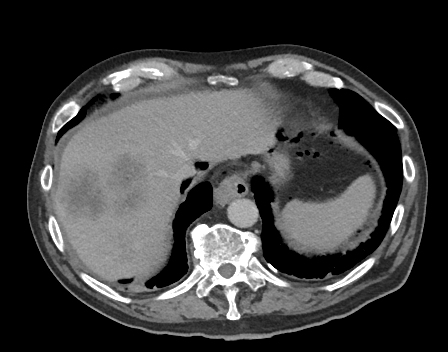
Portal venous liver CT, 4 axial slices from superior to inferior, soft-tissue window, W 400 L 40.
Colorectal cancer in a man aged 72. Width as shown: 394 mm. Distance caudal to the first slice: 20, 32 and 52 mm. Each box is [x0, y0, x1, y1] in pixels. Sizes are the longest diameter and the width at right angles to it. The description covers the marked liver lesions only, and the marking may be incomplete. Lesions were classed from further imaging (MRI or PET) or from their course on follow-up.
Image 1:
This slice shows three marked areas that are joined on neighboring slices. (1) 48 x 39 mm heterogeneous lesion in the right liver lobe, within [62, 168, 107, 220]. (2) Hypoattenuating mass, 39 x 31 mm, about 40 HU, in the right hepatic lobe, within [107, 154, 147, 190]. (3) Ovoid hypoattenuating mass, 36 x 24 mm, about 45 HU, in the right hepatic lobe, within [115, 183, 148, 215]. Part 1's attenuation varies from about 25 to 50 HU, relative to about 70 HU in the background liver.
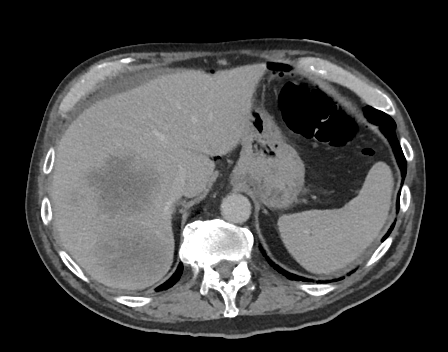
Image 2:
One marked liver lesion is cut in three separate parts on this slice. (1) Round heterogeneous lesion, 67 x 62 mm, in the right hepatic lobe, within [84, 151, 159, 218]. (2) 68 x 51 mm hypoattenuating mass in the right hepatic lobe, about 45 HU, within [92, 225, 168, 281]. (3) 19 x 14 mm oval mildly hypoattenuating focal lesion in the right hepatic lobe, about 60 HU, within [65, 190, 84, 206]. Most of part 1 measures between 25 and 50 HU, relative to about 75 HU in the background liver.
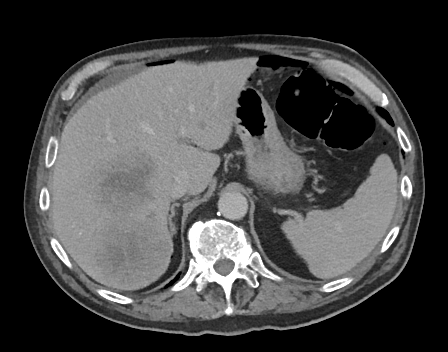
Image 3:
This slice shows two marked liver lesions. (1) 123 x 85 mm heterogeneous lesion mostly in the right hepatic lobe, within [84, 147, 169, 284]. (2) 8 mm hypoattenuating focal lesion in the left hepatic lobe, within [198, 121, 206, 128]. Lesion 1's attenuation varies from about 30 to 60 HU, relative to about 75 HU in the background liver.
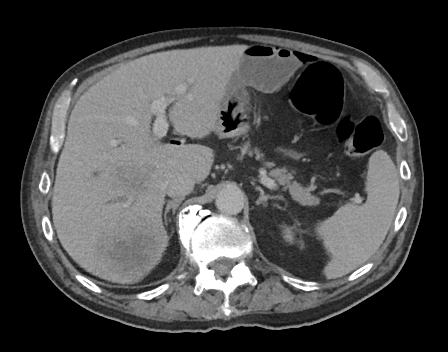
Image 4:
This slice shows two marked areas that are joined on neighboring slices. (1) Ovoid heterogeneous lesion, 56 x 42 mm, in the right liver lobe, posteriorly, within [97, 227, 159, 276]. (2) 40 x 30 mm mildly hypoattenuating lesion in the right hepatic lobe, about 55 HU, within [112, 160, 156, 194]. Part 1 measures mostly 25 to 50 HU, relative to about 65 HU in the background liver.
Impression: Partly confluent liver lesions in both lobes. The largest connected area has a longest axial diameter of 124 mm over all slices and a craniocaudal extent of 104 mm; its volume is about 330 mL.
Outcome: MRI, PET or follow-up imaging showed both to be malignant.